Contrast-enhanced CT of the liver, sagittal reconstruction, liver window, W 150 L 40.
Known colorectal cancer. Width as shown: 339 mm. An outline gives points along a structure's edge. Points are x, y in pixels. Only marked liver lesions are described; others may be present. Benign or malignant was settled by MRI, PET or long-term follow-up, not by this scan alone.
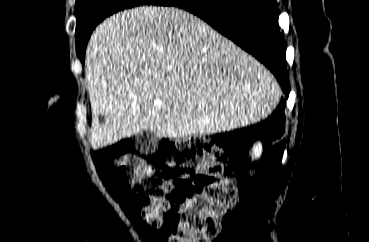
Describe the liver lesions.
A hypoattenuating lesion is seen in the liver; it measures about 9 x 7 mm on this plane.
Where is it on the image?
Its edge follows 98,115 105,115 105,121 98,121 97,120.
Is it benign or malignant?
It proved benign.